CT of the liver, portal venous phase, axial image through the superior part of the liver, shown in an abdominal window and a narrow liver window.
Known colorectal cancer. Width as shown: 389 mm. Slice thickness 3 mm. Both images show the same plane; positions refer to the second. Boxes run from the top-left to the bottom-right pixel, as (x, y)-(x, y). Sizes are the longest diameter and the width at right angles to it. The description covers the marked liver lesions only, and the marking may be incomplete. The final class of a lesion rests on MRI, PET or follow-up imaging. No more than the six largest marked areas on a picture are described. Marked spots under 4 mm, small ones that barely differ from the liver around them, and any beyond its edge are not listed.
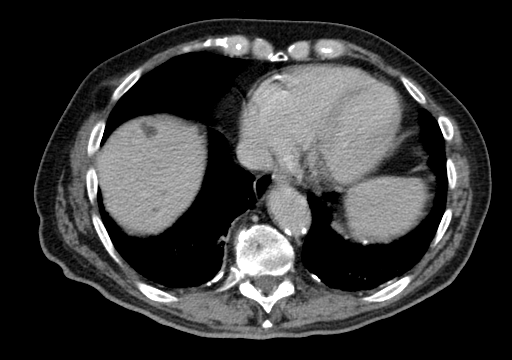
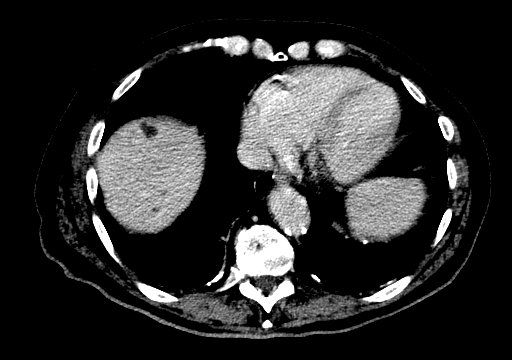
At least two marked liver lesions are seen on this slice. (1) Ovoid hypoattenuating lesion, 1.6 x 1.1 cm, in the right liver lobe, near the hepatic dome, subcapsular, within (140, 118)-(156, 138). (2) Hypoattenuating lesion, 0.6 x 0.3 cm, in the right hepatic lobe, near the dome, within (153, 207)-(159, 211). Lesion 2 is under 1 cm, too small to characterize on CT. Lesion 1 has about 70 HU lower attenuation than the background liver (20 versus 90 HU). Both proved benign.